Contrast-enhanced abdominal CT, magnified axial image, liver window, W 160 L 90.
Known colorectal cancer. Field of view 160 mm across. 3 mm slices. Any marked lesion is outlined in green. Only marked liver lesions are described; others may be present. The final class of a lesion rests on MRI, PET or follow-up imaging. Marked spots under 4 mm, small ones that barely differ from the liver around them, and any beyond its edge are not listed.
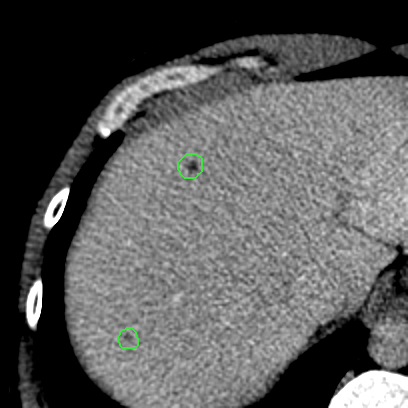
Description: This slice shows a hypoattenuating lesion of about 0.7 cm in the liver. It is too small to characterize.
Conclusion: Hypoattenuating lesion in the liver, 0.7 cm on this slice.
Outcome: MRI, PET or follow-up imaging showed it to be benign.